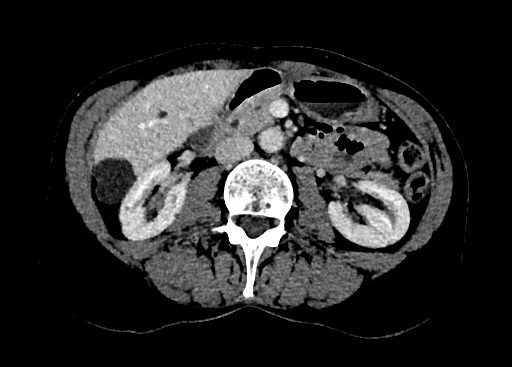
Liver CT with intravenous contrast, portal venous phase, axial, coronal and sagittal views through a lesion, liver window, W 200 L 80.
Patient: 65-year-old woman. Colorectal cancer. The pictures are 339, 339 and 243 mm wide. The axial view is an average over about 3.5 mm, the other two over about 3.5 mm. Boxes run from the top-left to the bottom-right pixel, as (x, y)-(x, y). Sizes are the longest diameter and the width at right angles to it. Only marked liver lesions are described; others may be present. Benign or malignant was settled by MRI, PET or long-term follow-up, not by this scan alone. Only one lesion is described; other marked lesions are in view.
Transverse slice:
A markedly hypoattenuating focal lesion is seen in the right hepatic lobe, in its inferior part, subcapsular; it measures about 32 by 29 mm on this slice. It has about 100 HU lower attenuation than the background liver (10 versus 110 HU). Its margin is well defined. It lies within (95, 158)-(136, 203).
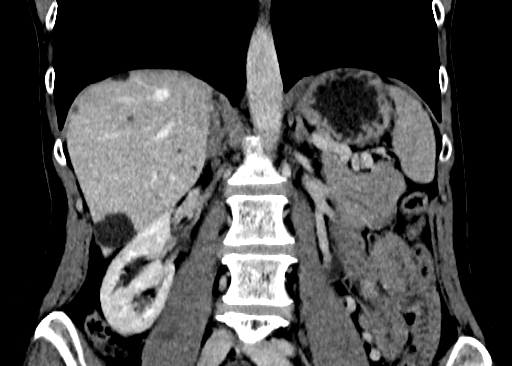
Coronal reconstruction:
28 by 26 mm. It lies within (95, 212)-(135, 247).
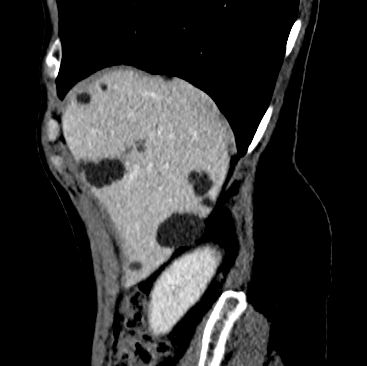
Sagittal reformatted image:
34 by 26 mm. Position: (157, 212)-(203, 247).
Impression: The lesion has a longest axial diameter of 33 mm over all slices and a craniocaudal extent of 24 mm; its volume is about 10 mL.
Final class: It proved benign.